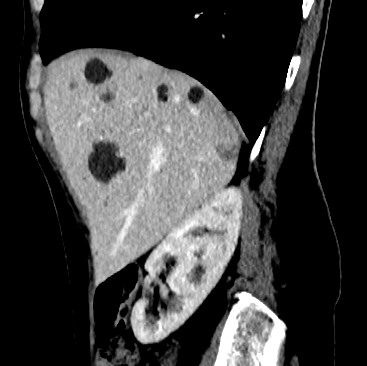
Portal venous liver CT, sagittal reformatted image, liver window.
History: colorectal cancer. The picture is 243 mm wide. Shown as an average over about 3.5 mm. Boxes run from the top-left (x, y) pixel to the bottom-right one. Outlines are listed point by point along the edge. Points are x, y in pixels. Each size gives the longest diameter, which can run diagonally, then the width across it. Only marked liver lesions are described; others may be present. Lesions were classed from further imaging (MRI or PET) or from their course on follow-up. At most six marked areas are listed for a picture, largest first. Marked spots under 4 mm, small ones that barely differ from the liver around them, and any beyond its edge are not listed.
This plane shows at least five marked liver lesions. (1) 2.9 x 2.5 cm round markedly hypoattenuating lesion in the right lobe, outline 97,140 116,141 119,155 123,156 125,160 123,168 113,173 112,177 108,178 106,182 95,177 88,164 88,156 93,148 94,141. (2) Round markedly hypoattenuating focal lesion, 1.8 x 1.7 cm, in the liver, outline 95,56 96,58 104,60 105,64 111,69 111,75 106,77 104,81 101,81 100,84 93,84 85,75 85,65 90,58 94,58. (3) Markedly hypoattenuating lesion, 1.3 x 1.1 cm, in the right liver lobe, posteriorly, subcapsular, outline 195,83 203,87 204,93 199,100 200,102 189,102 189,87. (4) 1.3 x 0.8 cm markedly hypoattenuating lesion in the right liver lobe, outline 159,83 167,83 168,100 159,100 157,91. (5) 0.5 x 0.3 cm hypoattenuating lesion in the liver, within (70, 82) to (77, 86). Lesion 5 is under 1 cm, too small to characterize on CT. Lesion 1 measures about 10 HU relative to about 110 HU in the background liver. Its margin is well defined. All of them proved benign.